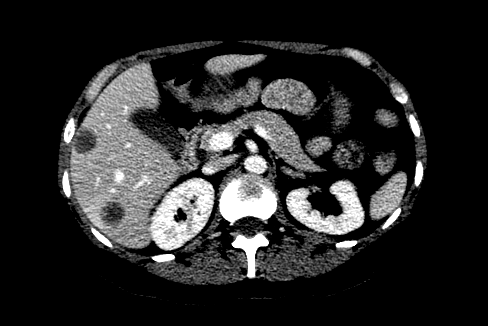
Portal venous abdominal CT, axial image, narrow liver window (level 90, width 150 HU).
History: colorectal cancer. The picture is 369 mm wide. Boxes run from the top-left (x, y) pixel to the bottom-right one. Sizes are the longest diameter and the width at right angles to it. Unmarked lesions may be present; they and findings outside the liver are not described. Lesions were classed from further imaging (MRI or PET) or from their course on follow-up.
Findings: Two focal liver lesions are marked on this slice. (1) 2.0 x 1.7 cm rounded hypoattenuating lesion in the right hepatic lobe, within (74, 128) to (97, 154). (2) Rounded hypoattenuating lesion, 1.9 x 1.7 cm, in the right liver lobe, posteriorly, within (102, 202) to (124, 225). Lesion 1 has about 50 HU lower attenuation than the background liver (55 versus 105 HU).
IMPRESSION: Two liver lesions in the right lobe, the larger 2.0 cm on this slice.
Outcome: On further imaging or long-term follow-up, both proved malignant.